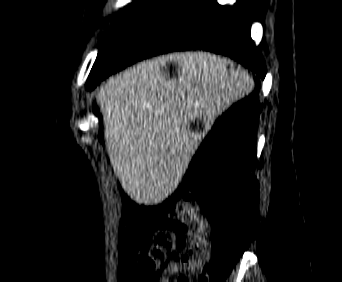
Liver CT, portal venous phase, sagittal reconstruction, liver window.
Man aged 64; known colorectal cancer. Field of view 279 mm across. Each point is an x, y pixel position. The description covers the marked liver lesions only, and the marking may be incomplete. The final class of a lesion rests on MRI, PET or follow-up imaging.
{"findings": "This plane shows three marked liver lesions. (1) Hypoattenuating focal lesion, 1.6 x 1.4 cm, in the right lobe, at (171, 68). (2) Hypoattenuating lesion, 1.4 x 1.2 cm, in the right liver lobe, at (197, 124). (3) 0.6 x 0.3 cm hypoattenuating focal lesion in the right hepatic lobe, with the plane passing through its right margin, at (229, 65).", "appearance": "Lesion 1's attenuation is about 55 HU; the background liver is about 110 HU.", "impression": "Three liver lesions in the right lobe, the largest 1.6 cm on this plane. All are hypoattenuating to the liver.", "outcome": "MRI, PET or follow-up imaging showed all of them to be benign."}